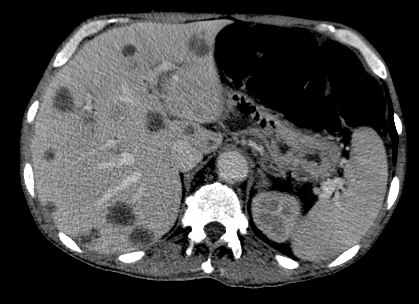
Abdominal CT with intravenous contrast, portal venous phase, axial slice, narrow liver window (level 80, width 200 HU).
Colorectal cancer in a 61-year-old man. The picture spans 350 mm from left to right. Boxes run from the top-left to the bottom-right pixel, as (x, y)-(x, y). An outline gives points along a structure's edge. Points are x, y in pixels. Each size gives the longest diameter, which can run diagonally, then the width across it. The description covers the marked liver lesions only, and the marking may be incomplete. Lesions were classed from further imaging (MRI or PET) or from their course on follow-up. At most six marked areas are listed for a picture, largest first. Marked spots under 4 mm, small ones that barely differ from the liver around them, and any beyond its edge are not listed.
{"findings": "At least 11 marked liver lesions are seen on this slice. (1) 48 x 24 mm lobulated or irregular hypoattenuating mass lesion in the right liver lobe, outline (117, 202) (122, 202) (129, 206) (135, 216) (134, 225) (136, 227) (143, 227) (151, 231) (153, 235) (153, 242) (150, 246) (140, 248) (131, 244) (130, 233) (134, 229) (132, 225) (118, 226) (107, 221) (108, 208). (2) Hypoattenuating lesion, 22 x 18 mm, about 40 HU, in the right liver lobe, within (53, 88)-(75, 112). (3) 19 x 17 mm hypoattenuating focal lesion in the liver, about 35 HU, within (146, 112)-(165, 133). (4) 20 x 15 mm oval hypoattenuating lesion in the left lobe, about 45 HU, within (188, 36)-(210, 57). (5) Oval hypoattenuating lesion, 18 x 11 mm, about 45 HU, in the right liver lobe, with the slice passing through its superior margin, within (81, 227)-(99, 243). (6) 12 x 10 mm hypoattenuating lesion in the liver, about 30 HU, within (123, 45)-(135, 56).", "appearance": "Lesion 1's attenuation is about 30 HU; the background liver is about 90 HU.", "impression": "Multiple liver lesions in both lobes, up to 48 mm here. All are hypoattenuating to the liver.", "outcome": "All of them were malignant."}